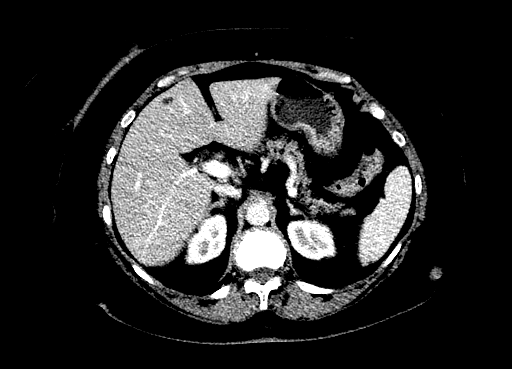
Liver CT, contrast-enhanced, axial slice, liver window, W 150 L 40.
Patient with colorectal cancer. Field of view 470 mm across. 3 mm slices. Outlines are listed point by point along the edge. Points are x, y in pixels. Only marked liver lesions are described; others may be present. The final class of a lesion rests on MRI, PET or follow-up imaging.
FINDINGS: There is an oval markedly hypoattenuating focal lesion in the liver, measuring about 13 by 9 mm. It measures about 10 HU relative to about 70 HU in the background liver. It is well defined. Its edge follows 166,96 167,97 172,96 174,98 171,105 169,103 168,105 164,106 162,104 161,100 162,98 164,98.
IMPRESSION: Oval markedly hypoattenuating focal lesion in the liver, 13 mm on this slice.
Result of further work-up: Benign.